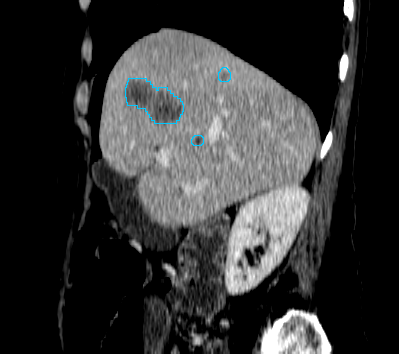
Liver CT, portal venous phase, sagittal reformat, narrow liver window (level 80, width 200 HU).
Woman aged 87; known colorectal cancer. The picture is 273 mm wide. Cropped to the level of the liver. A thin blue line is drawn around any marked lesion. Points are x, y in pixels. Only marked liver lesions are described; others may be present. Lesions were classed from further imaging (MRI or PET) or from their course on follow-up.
Liver: This plane shows three marked liver lesions. (1) 4.4 x 2.6 cm hypoattenuating lesion in the liver, at (161, 105). (2) Hypoattenuating lesion, 0.6 cm, in the right hepatic lobe, with the plane passing through its right margin, at (224, 75). (3) 0.5 cm hypoattenuating focal lesion in the right hepatic lobe, at (197, 140). Lesion 3 is under 1 cm, too small to characterize on CT. Lesion 1 has about 45 HU lower attenuation than the background liver (50 versus 95 HU).
Impression: Three liver lesions, the largest 4.4 cm on this plane. All are hypoattenuating to the liver.
Outcome: Malignant: lesions 1 and 2. Benign: lesion 3.